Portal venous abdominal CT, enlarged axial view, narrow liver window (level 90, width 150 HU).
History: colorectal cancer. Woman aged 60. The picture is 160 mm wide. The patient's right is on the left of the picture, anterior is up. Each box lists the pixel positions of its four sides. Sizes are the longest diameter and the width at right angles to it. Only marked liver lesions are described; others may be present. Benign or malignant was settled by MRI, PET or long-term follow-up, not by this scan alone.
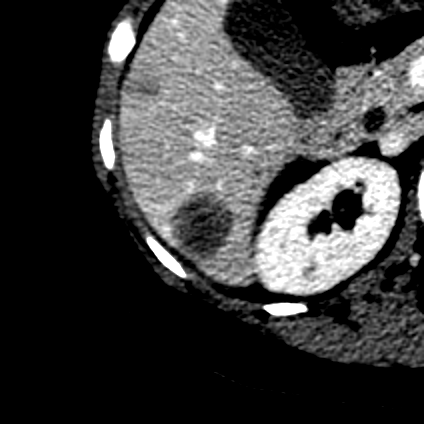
{"findings": "Hypoattenuating lesion in the right lobe, posteriorly, about 26 x 24 mm.", "appearance": "It has about 60 HU lower attenuation than the background liver (45 versus 105 HU).", "position": "It lies within left=174, top=196, right=235, bottom=261.", "impression": "Hypoattenuating lesion in the right lobe, 26 mm on this slice.", "outcome": "On further imaging or long-term follow-up, it proved malignant."}